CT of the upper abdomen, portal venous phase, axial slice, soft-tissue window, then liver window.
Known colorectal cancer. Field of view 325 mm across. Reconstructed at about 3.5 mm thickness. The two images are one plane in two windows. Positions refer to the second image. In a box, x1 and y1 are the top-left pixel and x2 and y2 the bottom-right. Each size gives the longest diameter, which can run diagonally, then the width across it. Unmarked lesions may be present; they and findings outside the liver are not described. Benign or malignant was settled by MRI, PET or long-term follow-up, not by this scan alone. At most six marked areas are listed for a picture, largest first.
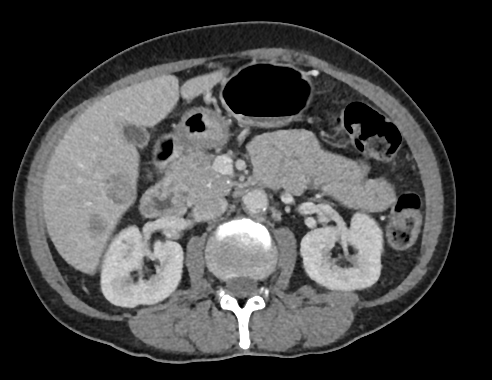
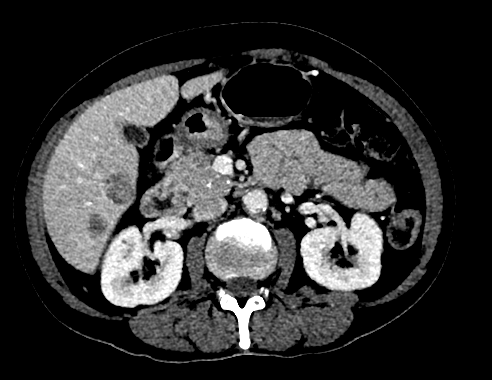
This slice shows two marked liver lesions. (1) 2.7 x 2.2 cm hypoattenuating lesion in the right lobe, subcapsular, within x1=103 y1=169 x2=133 y2=208. (2) Hypoattenuating lesion, 2.0 x 1.5 cm, in the right liver lobe, within x1=86 y1=209 x2=109 y2=236. Lesion 1 measures about 70 HU relative to about 105 HU in the background liver. Both proved to be malignant.